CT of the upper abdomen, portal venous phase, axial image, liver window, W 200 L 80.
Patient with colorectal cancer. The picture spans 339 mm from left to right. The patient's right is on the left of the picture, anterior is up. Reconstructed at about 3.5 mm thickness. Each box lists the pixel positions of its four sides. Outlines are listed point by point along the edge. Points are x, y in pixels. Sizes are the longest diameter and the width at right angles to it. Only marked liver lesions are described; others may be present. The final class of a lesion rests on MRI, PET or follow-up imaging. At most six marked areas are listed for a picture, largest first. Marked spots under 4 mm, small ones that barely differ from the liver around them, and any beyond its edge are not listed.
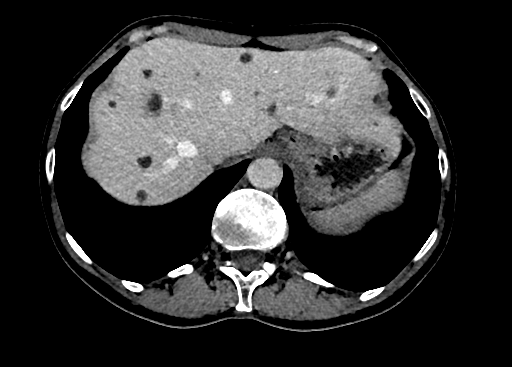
FINDINGS: At least 11 marked liver lesions are seen on this slice. (1) 1.6 x 1.1 cm hypoattenuating focal lesion in the liver, outline (151, 94) (159, 94) (161, 96) (162, 109) (159, 116) (154, 116) (146, 110) (146, 105) (148, 104). (2) Markedly hypoattenuating lesion, 1.1 x 1.0 cm, in the right hepatic lobe, outline (145, 155) (149, 155) (153, 159) (153, 164) (147, 169) (140, 168) (138, 164) (138, 159). (3) 1.0 x 0.9 cm round hypoattenuating focal lesion in the right lobe, posteriorly, subcapsular, outline (139, 189) (143, 189) (147, 192) (147, 202) (138, 202) (136, 193). (4) Hypoattenuating lesion, 0.9 cm, in the left liver lobe, outline (330, 87) (334, 87) (338, 90) (338, 93) (333, 98) (329, 98) (326, 95) (326, 90). (5) 0.8 cm hypoattenuating lesion in the left lobe, outline (375, 94) (381, 95) (383, 99) (381, 104) (375, 104) (372, 101) (372, 96). (6) Hypoattenuating lesion, 0.7 cm, in the left liver lobe, within left=241, top=54, right=250, bottom=62. Lesions 4 and 5 are too small to characterize. Lesion 1 has about 80 HU lower attenuation than the background liver (25 versus 105 HU). It is well defined.
Impression: Multiple liver lesions in both lobes, up to 1.6 cm here. All are hypoattenuating to the liver.
Outcome: On further imaging or long-term follow-up, all of them proved benign.